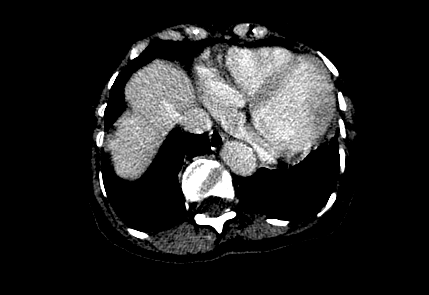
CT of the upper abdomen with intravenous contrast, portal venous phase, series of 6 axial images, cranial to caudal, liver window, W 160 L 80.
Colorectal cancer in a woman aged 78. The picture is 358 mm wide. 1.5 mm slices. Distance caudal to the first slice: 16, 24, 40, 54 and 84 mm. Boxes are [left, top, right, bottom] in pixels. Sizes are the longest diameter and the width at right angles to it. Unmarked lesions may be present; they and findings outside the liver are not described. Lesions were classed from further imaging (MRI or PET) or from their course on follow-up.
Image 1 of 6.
Ovoid hypoattenuating lesion in the right lobe, subcapsular, about 1.0 x 0.7 cm. This slice passes through the superior margin of the lesion. It measures about 50 HU relative to about 100 HU in the background liver. It lies within [126, 175, 138, 182]. It proved to be malignant.
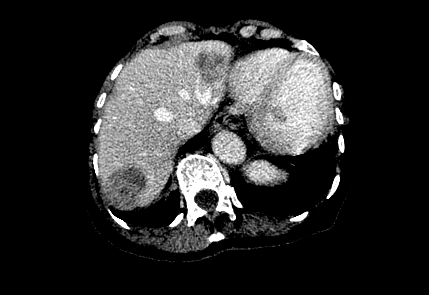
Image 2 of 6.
This slice shows two marked liver lesions. (1) 3.7 x 3.3 cm hypoattenuating mass lesion in the right hepatic lobe, within [104, 168, 147, 208]. (2) 2.9 x 2.7 cm round hypoattenuating lesion in the left lobe, about 75 HU, within [195, 48, 226, 82]. Lesion 1 has about 40 HU lower attenuation than the background liver (60 versus 100 HU). Both proved to be malignant.
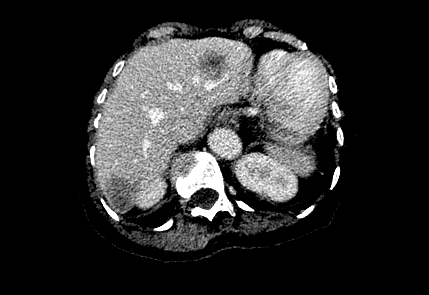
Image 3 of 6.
Two focal liver lesions are marked on this slice. (1) Round hypoattenuating lesion, 2.9 x 2.8 cm, in the right liver lobe, within [108, 177, 140, 209]. (2) 2.2 x 2.0 cm hypoattenuating lesion in the left liver lobe, about 65 HU, within [200, 52, 225, 76]. Lesion 1's attenuation is about 65 HU; the background liver is about 100 HU. Both proved malignant.
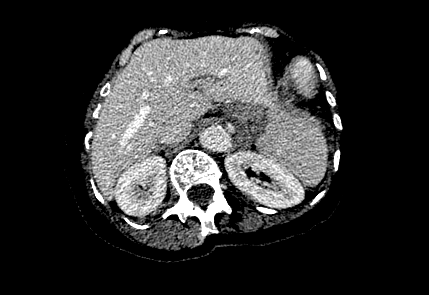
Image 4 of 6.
There is a hypoattenuating lesion in the left liver lobe, measuring about 0.5 cm. It is under 1 cm, too small to characterize on CT. Its bounding box is [254, 50, 259, 54]. On further imaging or long-term follow-up, it proved benign.
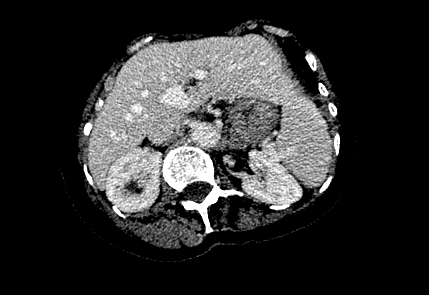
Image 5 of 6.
No liver lesion is outlined on this slice.
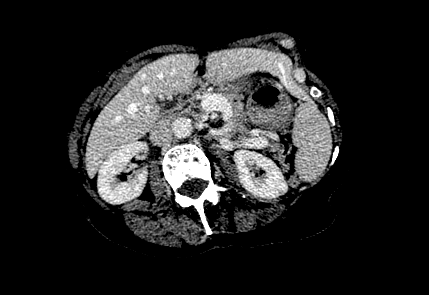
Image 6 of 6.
No liver lesion is outlined on this slice.
IMPRESSION: Three marked liver lesions are seen on these slices in both lobes. Over all slices, the largest is 3.7 x 3.8 x 3.0 cm in extent (transverse x anteroposterior x craniocaudal), about 15 mL.
Outcome: Two proved malignant and one benign.